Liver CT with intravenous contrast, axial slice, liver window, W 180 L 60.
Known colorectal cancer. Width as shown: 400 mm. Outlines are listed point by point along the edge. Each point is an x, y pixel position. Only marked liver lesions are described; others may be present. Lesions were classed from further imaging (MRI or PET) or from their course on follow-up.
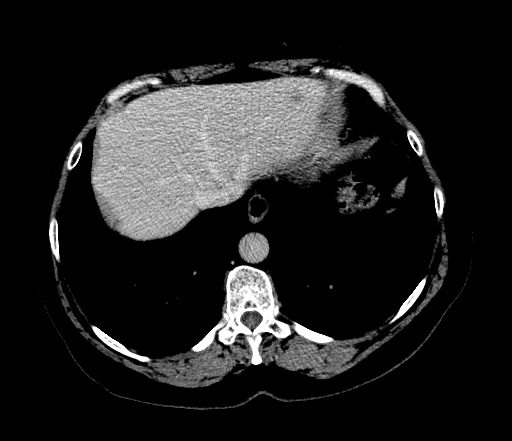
Description: This slice shows an oval mildly hypoattenuating focal lesion of about 1.6 x 1.2 cm in the left liver lobe. Its attenuation is about 70 HU; the background liver is about 90 HU. Outline: 291,87 299,89 304,94 302,102 298,106 295,106 289,98 289,89.
Impression: Oval mildly hypoattenuating focal lesion of 1.6 cm in the left liver lobe.
Result of further work-up: Malignant lesion.